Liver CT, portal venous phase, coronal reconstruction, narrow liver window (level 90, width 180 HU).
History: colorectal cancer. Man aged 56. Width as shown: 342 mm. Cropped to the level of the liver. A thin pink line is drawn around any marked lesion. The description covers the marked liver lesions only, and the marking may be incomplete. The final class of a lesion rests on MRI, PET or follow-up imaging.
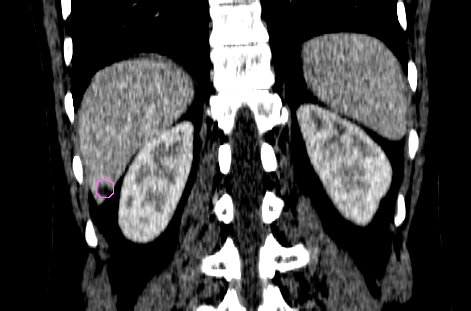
Description: There is a rounded hypoattenuating lesion in the right lobe, inferiorly, subcapsular, measuring about 10 x 10 mm. Its attenuation is about 20 HU; the background liver is about 95 HU. It is well defined.
IMPRESSION: Rounded hypoattenuating lesion in the right lobe, up to 10 mm here.
Outcome: It was classed as benign on MRI, PET or follow-up.